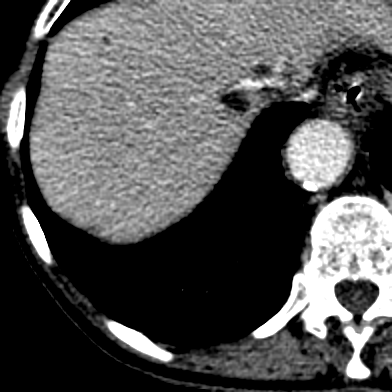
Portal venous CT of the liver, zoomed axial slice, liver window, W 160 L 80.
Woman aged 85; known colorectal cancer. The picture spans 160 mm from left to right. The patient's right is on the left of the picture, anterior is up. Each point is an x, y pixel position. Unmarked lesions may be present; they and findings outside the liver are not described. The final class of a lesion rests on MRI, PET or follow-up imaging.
Findings: Two marked liver lesions are seen on this slice. (1) 14 by 10 mm markedly hypoattenuating focal lesion in the liver, near the hepatic dome, at (234, 98). (2) 5 by 3 mm hypoattenuating lesion in the right hepatic lobe, near the hepatic dome, at (105, 41). Lesion 2 is too small to characterize. Lesion 1 has about 75 HU lower attenuation than the background liver (10 versus 85 HU). Its margin is well defined.
Conclusion: Two liver lesions, the larger 14 mm on this slice.
Final class: Both proved benign.